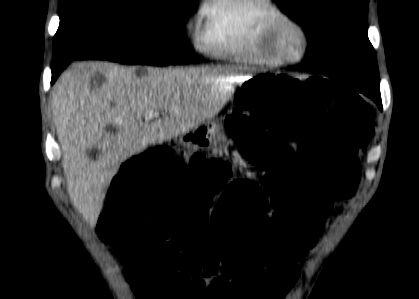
Portal venous abdominal CT, coronal reformat, narrow liver window (level 80, width 200 HU).
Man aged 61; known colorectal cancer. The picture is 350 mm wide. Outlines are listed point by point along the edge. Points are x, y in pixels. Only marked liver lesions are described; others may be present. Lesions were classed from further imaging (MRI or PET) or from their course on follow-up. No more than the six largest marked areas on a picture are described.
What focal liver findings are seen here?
Five focal liver lesions are marked on this plane. (1) 17 x 13 mm hypoattenuating lesion in the right liver lobe, outline 96,69 100,69 100,71 105,74 106,80 105,83 102,83 101,85 95,85 94,88 92,88 90,83 90,77 91,74 96,71. (2) 14 x 12 mm hypoattenuating lesion in the right lobe, about 35 HU, outline 90,146 97,146 98,148 100,148 101,155 99,156 98,159 90,159 87,155 85,155 86,148 89,148. (3) Rounded hypoattenuating lesion, 12 x 11 mm, about 40 HU, in the liver, subcapsular, outline 139,65 144,65 148,69 148,73 146,73 145,76 143,76 142,78 138,78 135,73 135,69. (4) 11 x 10 mm rounded hypoattenuating lesion in the right liver lobe, about 40 HU, outline 108,122 113,122 114,124 116,124 116,126 118,127 116,133 108,133 106,128. (5) 5 mm hypoattenuating focal lesion in the right lobe, outline 111,100 114,100 114,104 110,104. Lesion 5 is too small to characterize.
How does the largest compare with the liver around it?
Lesion 1 has about 35 HU lower attenuation than the background liver (50 versus 85 HU).
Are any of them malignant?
All of them proved malignant.